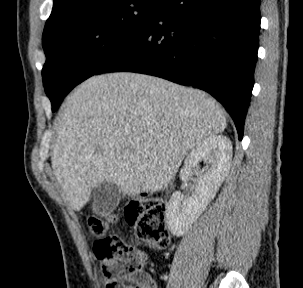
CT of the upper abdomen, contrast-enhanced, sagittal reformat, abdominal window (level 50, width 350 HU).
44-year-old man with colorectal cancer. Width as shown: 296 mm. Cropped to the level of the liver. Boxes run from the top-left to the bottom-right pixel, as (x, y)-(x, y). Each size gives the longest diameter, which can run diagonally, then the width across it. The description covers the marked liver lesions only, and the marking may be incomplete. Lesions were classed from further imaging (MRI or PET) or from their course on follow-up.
Rounded hypoattenuating lesion in the liver, about 11 x 10 mm. Its attenuation is about 60 HU; the background liver is about 100 HU. Location on the image: (93, 146)-(102, 154). It proved malignant.